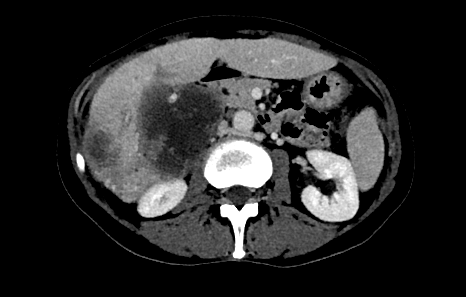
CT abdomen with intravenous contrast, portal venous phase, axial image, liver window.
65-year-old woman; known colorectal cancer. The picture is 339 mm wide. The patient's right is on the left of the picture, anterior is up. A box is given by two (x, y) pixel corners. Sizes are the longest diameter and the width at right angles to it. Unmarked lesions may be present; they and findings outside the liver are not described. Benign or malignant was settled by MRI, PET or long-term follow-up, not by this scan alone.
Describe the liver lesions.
This slice shows two marked areas that are joined on neighboring slices.
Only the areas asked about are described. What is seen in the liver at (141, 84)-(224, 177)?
Oval heterogeneous lesion mainly in the right lobe, about 78 by 56 mm. Most of it measures between 25 and 60 HU, relative to about 105 HU in the background liver. Its attenuation is lowest at the center. It proved malignant.
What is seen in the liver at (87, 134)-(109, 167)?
Hypoattenuating focal lesion in the right lobe, about 25 by 18 mm. It has about 35 HU lower attenuation than the adjacent liver (55 versus 90 HU). It was classed as malignant.